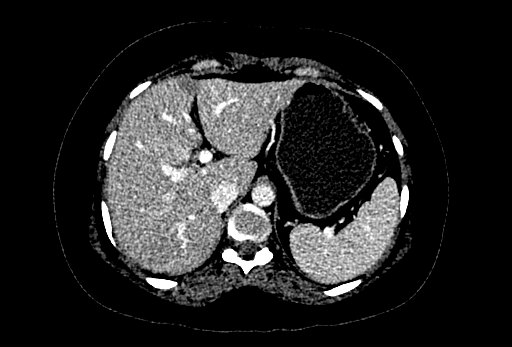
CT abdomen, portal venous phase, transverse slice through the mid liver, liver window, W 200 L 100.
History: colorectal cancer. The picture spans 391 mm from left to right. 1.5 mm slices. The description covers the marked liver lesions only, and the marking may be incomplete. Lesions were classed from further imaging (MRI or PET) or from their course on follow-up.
Findings: Oval hypoattenuating lesion in the liver, about 16 by 12 mm. It measures about 80 HU relative to about 115 HU in the background liver.
IMPRESSION: Oval hypoattenuating lesion in the liver, up to 16 mm here.
Final classification: Benign lesion.